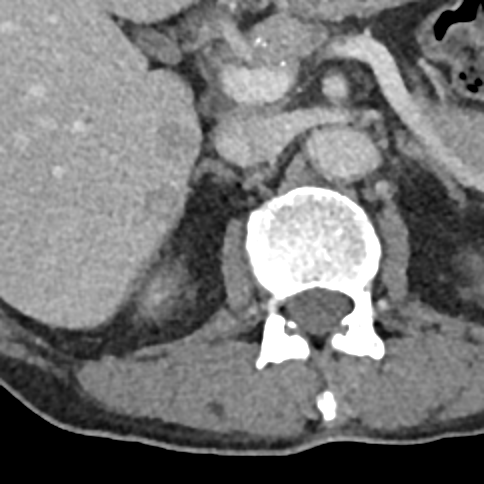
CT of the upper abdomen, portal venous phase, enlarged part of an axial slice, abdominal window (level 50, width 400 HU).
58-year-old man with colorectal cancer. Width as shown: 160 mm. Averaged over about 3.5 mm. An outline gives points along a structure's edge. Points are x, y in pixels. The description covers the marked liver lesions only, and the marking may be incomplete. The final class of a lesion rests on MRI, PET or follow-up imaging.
{"findings": "Two marked liver lesions are seen on this slice. (1) Oval hypoattenuating lesion, 22 x 13 mm, in the right hepatic lobe, subcapsular, outline 158,178 177,180 185,194 185,201 165,223 151,231 142,231 128,221 128,214 148,189 148,184. (2) 18 x 14 mm oval hypoattenuating focal lesion in the right lobe, subcapsular, about 80 HU, outline 176,116 201,128 201,135 177,163 164,163 152,153 152,136 160,124.", "appearance": "Lesion 1 measures about 85 HU relative to about 110 HU in the background liver.", "impression": "Two liver lesions in the right lobe, the larger 22 mm on this slice.", "outcome": "On further imaging or long-term follow-up, both proved malignant."}